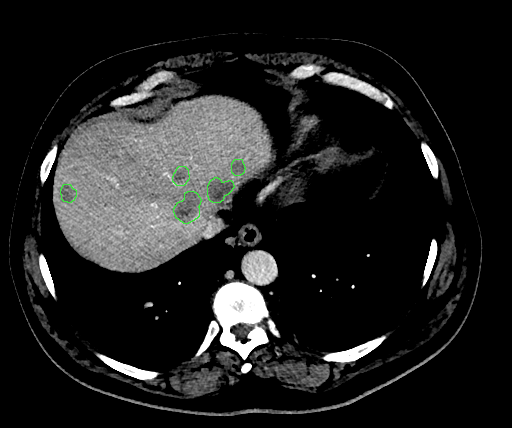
CT of the upper abdomen with intravenous contrast, portal venous phase, axial image through the superior part of the liver, liver window.
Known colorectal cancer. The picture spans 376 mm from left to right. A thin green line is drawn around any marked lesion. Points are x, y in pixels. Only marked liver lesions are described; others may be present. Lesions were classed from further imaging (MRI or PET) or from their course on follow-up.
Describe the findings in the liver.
Five marked liver lesions are seen on this slice. (1) Oval hypoattenuating focal lesion, 24 by 17 mm, in the liver, at (186, 211). (2) 20 by 15 mm oval hypoattenuating focal lesion in the liver, about 50 HU, at (216, 190). (3) Round hypoattenuating lesion, 13 by 10 mm, about 60 HU, in the right hepatic lobe, at (68, 194). (4) Hypoattenuating lesion, 12 by 9 mm, about 60 HU, in the left lobe, at (238, 168). (5) 11 by 8 mm oval hypoattenuating lesion in the liver, about 60 HU, at (181, 176).
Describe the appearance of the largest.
Lesion 1 measures about 60 HU relative to about 80 HU in the background liver.
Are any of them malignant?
MRI, PET or follow-up imaging showed all of them to be malignant.